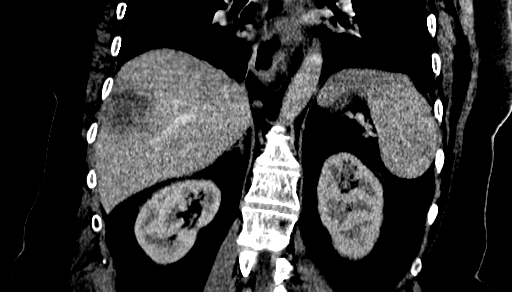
Liver CT with intravenous contrast, portal venous phase, coronal reconstruction, narrow liver window (level 80, width 150 HU).
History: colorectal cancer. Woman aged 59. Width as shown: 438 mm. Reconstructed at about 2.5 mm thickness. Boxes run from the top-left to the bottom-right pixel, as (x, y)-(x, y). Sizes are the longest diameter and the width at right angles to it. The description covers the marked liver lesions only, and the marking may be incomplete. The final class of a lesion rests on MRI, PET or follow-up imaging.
Findings: Rounded hypoattenuating mass lesion in the right hepatic lobe, about 46 by 43 mm. It has about 30 HU lower attenuation than the background liver (50 versus 80 HU). Its bounding box is (103, 87)-(153, 132).
Impression: Rounded hypoattenuating mass lesion of 46 mm in the right hepatic lobe.
Outcome: It was classed as benign on MRI, PET or follow-up.